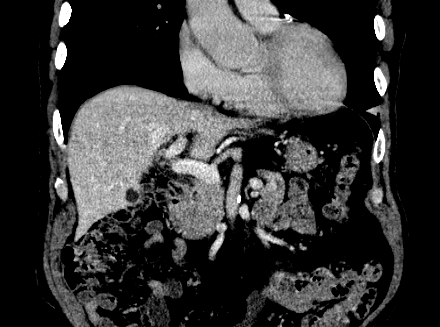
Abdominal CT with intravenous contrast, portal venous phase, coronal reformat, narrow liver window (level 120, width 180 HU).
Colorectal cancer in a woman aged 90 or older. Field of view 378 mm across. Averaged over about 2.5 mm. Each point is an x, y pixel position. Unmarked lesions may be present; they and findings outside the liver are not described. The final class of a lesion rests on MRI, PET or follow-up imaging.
Findings: There is a rounded hypoattenuating lesion in the right liver lobe, measuring about 11 by 10 mm. Its attenuation is about 55 HU; the background liver is about 150 HU. It is well circumscribed. It lies at (131, 193).
Conclusion: Rounded hypoattenuating lesion in the right liver lobe, up to 11 mm here.
Result of further work-up: Benign.